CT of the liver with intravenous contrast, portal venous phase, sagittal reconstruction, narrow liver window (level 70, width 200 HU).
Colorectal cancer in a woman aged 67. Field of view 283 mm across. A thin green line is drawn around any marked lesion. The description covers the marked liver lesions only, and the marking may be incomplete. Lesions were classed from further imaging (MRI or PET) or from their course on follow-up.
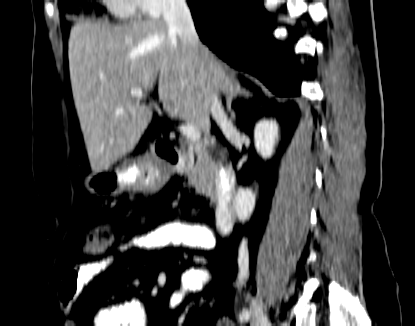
FINDINGS: No focal liver lesion is marked on this plane. Liver attenuation is about 90 HU.